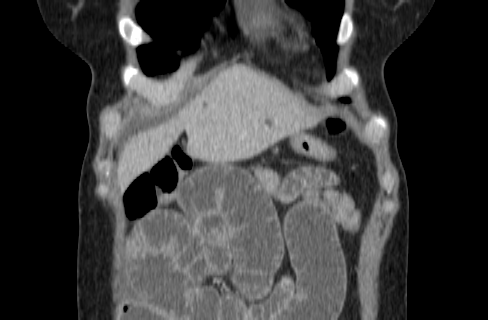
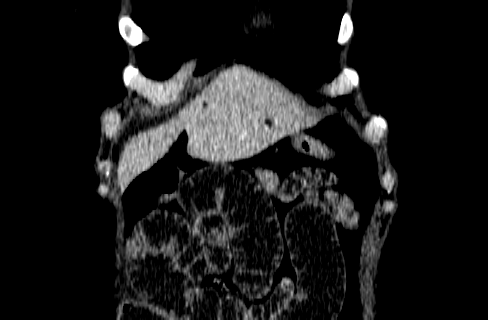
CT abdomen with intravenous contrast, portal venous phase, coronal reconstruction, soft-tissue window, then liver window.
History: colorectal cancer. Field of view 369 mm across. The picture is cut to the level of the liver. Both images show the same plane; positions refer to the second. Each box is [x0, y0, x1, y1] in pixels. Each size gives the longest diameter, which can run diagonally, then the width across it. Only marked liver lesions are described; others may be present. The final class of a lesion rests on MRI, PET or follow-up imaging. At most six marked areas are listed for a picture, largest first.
Liver: Two marked liver lesions are seen on this plane. (1) Hypoattenuating lesion, 0.9 x 0.7 cm, in the left liver lobe, within [264, 119, 274, 126]. (2) 0.6 x 0.4 cm hypoattenuating lesion in the liver, within [202, 101, 207, 107]. They are too small to characterize on this CT alone.
Impression: Two liver lesions, the larger 0.9 cm on this plane.
Outcome: MRI, PET or follow-up imaging showed both to be benign.